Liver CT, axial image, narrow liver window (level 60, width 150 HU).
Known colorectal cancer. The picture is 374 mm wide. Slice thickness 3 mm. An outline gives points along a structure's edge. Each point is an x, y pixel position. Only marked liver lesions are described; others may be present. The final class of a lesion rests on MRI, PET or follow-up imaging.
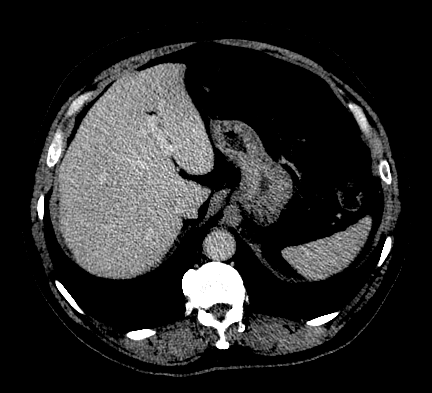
Findings: No focal lesion was marked in the liver shown.